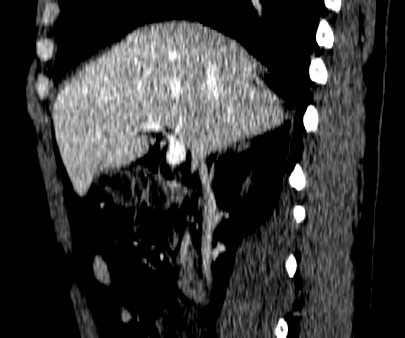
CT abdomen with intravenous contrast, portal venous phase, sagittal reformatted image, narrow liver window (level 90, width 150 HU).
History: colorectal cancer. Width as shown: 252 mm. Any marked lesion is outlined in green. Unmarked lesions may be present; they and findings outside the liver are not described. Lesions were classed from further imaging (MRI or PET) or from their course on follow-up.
FINDINGS: No focal liver lesion is marked on this plane. Liver attenuation is about 110 HU.